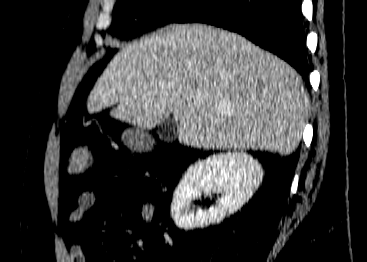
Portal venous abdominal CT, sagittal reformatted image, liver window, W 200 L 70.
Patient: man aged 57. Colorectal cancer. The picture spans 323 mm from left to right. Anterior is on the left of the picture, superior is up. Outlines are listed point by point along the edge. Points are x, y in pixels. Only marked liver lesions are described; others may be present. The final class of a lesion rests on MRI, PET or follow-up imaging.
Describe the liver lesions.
No focal lesion was marked in the liver shown.